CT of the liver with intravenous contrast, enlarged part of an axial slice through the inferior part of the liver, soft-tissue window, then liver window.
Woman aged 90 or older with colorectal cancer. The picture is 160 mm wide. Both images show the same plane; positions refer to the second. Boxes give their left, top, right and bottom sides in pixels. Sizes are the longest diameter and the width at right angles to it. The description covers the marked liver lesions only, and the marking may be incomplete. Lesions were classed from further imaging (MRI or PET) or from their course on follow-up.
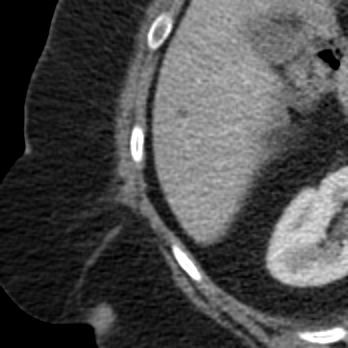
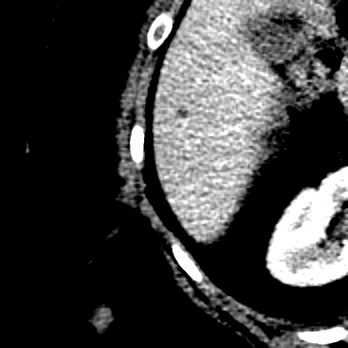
Description: Hypoattenuating lesion in the right liver lobe, inferiorly, about 5 x 3 mm. It is too small to characterize. It lies within left=178, top=108, right=185, bottom=115.
Conclusion: Hypoattenuating lesion in the right liver lobe, 5 mm on this slice.
Outcome: It was classed as benign on MRI, PET or follow-up.